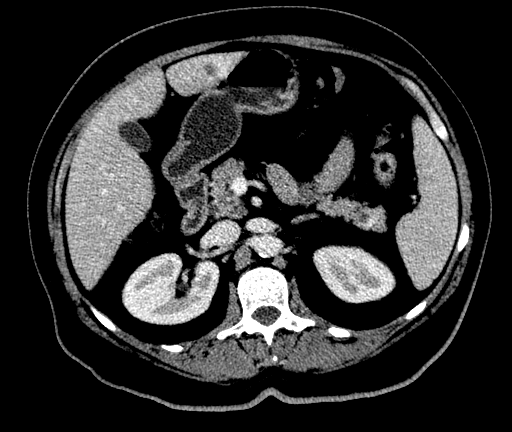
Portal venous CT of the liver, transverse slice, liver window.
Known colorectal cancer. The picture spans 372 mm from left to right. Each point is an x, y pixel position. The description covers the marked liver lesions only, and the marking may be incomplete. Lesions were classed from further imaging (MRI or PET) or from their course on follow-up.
This slice shows a hypoattenuating lesion of about 8 x 6 mm in the left liver lobe. This is a slice through the inferior margin of the lesion. Position: (209, 72). On further imaging or long-term follow-up, it proved benign.